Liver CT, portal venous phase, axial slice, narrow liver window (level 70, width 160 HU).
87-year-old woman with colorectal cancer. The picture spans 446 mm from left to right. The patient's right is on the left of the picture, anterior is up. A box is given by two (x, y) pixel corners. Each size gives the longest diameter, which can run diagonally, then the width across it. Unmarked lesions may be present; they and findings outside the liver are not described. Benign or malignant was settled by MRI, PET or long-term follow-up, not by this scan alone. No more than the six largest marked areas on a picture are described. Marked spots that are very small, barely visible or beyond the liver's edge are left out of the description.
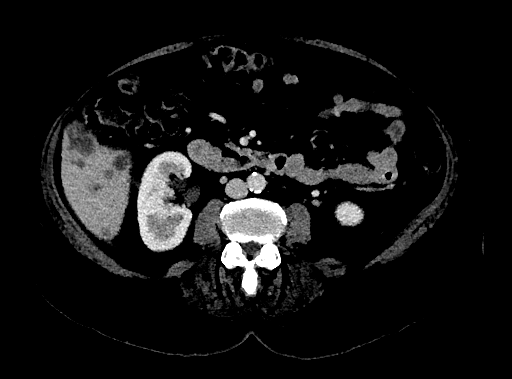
- Findings: This slice shows at least five marked areas in the liver. Areas 2 and 4 join outside this slice. (1) 34 by 21 mm hypoattenuating lesion in the right lobe, subcapsular, within (67, 120)-(96, 156). (2) 15 by 12 mm hypoattenuating lesion in the right lobe, about 25 HU, within (112, 155)-(128, 171). (3) 10 by 9 mm hypoattenuating lesion in the right liver lobe, within (74, 158)-(84, 168). (4) 10 by 8 mm hypoattenuating lesion in the right liver lobe, within (105, 169)-(114, 178). (5) Hypoattenuating focal lesion, 9 by 6 mm, in the right hepatic lobe, within (92, 184)-(101, 191).
- Appearance: Area 1's attenuation is about 30 HU; the background liver is about 75 HU.
- Impression: Multiple liver lesions in the right lobe, up to 34 mm here. All are hypoattenuating to the liver.
- Outcome: All of them were malignant.